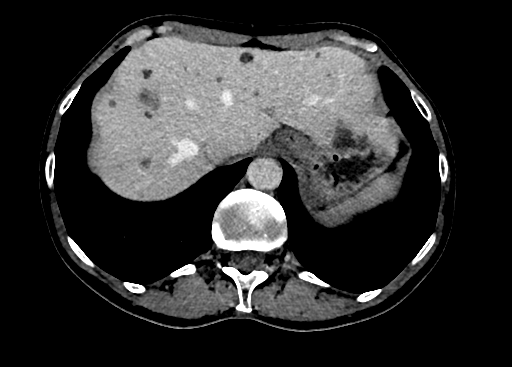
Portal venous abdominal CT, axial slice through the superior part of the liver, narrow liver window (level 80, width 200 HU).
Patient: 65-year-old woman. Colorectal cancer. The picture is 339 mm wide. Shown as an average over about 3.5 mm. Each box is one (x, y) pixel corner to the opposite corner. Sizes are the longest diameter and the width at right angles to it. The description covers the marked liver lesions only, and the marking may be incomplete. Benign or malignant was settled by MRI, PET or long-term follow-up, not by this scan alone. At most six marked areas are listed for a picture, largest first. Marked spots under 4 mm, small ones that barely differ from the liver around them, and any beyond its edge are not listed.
FINDINGS: This slice shows at least 12 marked areas in the liver. Some of them join outside this slice. (1) Markedly hypoattenuating lesion, 22 x 12 mm, in the liver, within (334, 127) to (366, 148). (2) 15 x 8 mm hypoattenuating focal lesion in the liver, within (141, 90) to (157, 109). (3) 10 x 9 mm rounded hypoattenuating focal lesion in the right liver lobe, within (138, 155) to (153, 169). (4) Round hypoattenuating focal lesion, 10 x 8 mm, in the left lobe, within (239, 52) to (253, 64). (5) Hypoattenuating focal lesion, 9 x 7 mm, in the liver, within (142, 68) to (152, 80). (6) Hypoattenuating lesion, 8 mm, in the left liver lobe, subcapsular, within (372, 94) to (383, 104). Areas 5 and 6 are under 1 cm, too small to characterize on CT. Area 1 measures about 20 HU relative to about 95 HU in the adjacent liver.
Conclusion: Multiple liver lesions in both lobes, up to 22 mm here. All are hypoattenuating to the liver.
Final class: All of them were benign.